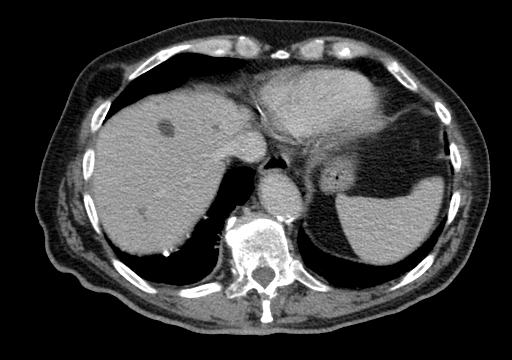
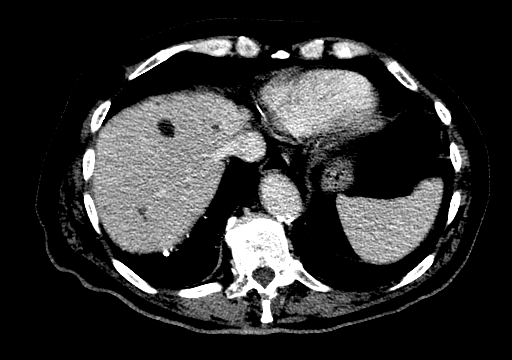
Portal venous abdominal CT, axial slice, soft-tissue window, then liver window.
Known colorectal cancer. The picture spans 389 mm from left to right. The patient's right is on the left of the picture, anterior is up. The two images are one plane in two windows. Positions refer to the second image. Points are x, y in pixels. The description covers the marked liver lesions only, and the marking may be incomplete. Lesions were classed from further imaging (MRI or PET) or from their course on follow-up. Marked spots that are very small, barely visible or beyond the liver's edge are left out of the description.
Description: This slice shows at least three marked liver lesions. (1) Oval markedly hypoattenuating focal lesion, 18 by 13 mm, in the right lobe, at (165, 126). (2) Hypoattenuating focal lesion, 16 by 8 mm, about 45 HU, in the right lobe, posteriorly, at (141, 211). (3) Hypoattenuating focal lesion, 7 mm, in the liver, at (216, 128). Lesion 3 is too small to characterize on this CT alone. Lesion 1 has about 85 HU lower attenuation than the background liver (5 versus 90 HU). It is well defined.
Impression: Multiple liver lesions, up to 18 mm here. All are hypoattenuating to the liver.
Outcome: All of them proved benign.